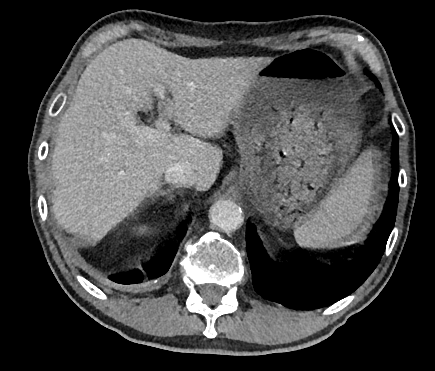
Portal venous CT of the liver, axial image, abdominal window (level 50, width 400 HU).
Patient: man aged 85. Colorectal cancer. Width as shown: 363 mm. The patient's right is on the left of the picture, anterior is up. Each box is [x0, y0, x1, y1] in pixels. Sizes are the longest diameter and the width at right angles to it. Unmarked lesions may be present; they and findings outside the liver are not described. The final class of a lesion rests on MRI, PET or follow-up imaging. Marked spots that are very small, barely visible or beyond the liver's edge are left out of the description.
No liver lesion was outlined on this slice. The liver measures about 100 HU.